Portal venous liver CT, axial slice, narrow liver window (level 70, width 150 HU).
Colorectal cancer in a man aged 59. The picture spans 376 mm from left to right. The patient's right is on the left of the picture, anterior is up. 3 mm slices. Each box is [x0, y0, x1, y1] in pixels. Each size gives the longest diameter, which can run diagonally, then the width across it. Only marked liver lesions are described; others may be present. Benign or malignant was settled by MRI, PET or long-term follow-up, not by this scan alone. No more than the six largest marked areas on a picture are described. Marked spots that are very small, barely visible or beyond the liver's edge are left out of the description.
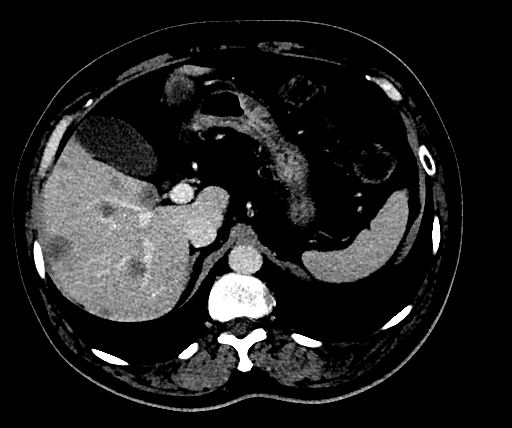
FINDINGS: At least seven marked liver lesions are seen on this slice. (1) 18 by 17 mm hypoattenuating lesion in the right lobe, within [50, 235, 73, 258]. (2) Ovoid hypoattenuating lesion, 17 by 12 mm, in the right lobe, subcapsular, within [141, 185, 156, 207]. (3) Rounded markedly hypoattenuating lesion, 15 by 13 mm, in the left hepatic lobe, with the slice passing through its inferior margin, within [171, 81, 189, 100]. (4) 14 by 13 mm round hypoattenuating lesion in the right hepatic lobe, posteriorly, within [127, 258, 145, 277]. (5) Hypoattenuating focal lesion, 11 by 9 mm, in the right lobe, within [101, 203, 113, 217]. (6) Hypoattenuating lesion, 10 by 7 mm, in the right hepatic lobe, within [110, 177, 120, 190]. Lesion 1 measures about 50 HU relative to about 75 HU in the background liver.
Conclusion: Multiple liver lesions in both lobes, up to 18 mm here. All are hypoattenuating to the liver.
Outcome: On further imaging or long-term follow-up, all of them proved malignant.